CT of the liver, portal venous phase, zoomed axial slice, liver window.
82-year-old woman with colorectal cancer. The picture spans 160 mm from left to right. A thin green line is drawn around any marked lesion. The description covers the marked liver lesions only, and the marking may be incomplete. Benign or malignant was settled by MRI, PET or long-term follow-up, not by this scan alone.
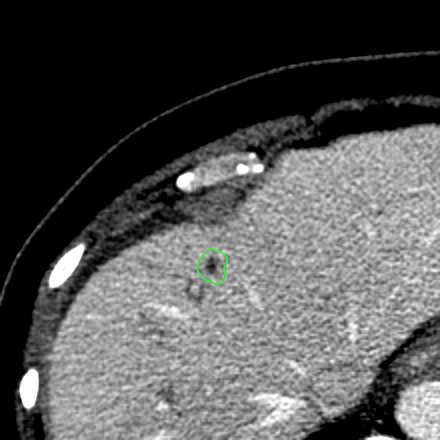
This slice shows a hypoattenuating lesion of about 10 x 7 mm in the liver. It was classed as benign.